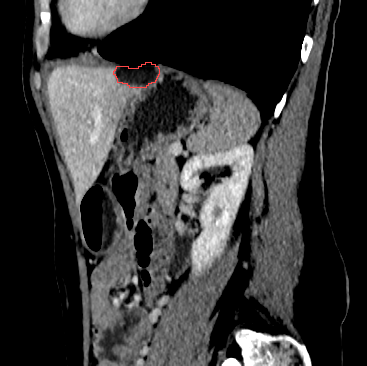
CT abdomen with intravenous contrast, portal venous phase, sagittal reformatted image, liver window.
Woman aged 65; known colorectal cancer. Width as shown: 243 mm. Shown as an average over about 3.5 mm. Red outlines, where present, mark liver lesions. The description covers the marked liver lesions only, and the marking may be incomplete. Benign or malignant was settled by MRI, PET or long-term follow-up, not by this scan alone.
FINDINGS: Markedly hypoattenuating focal lesion in the liver, subcapsular, about 30 by 16 mm. It has about 110 HU lower attenuation than the background liver (0 versus 110 HU).
IMPRESSION: Markedly hypoattenuating focal lesion in the liver, 30 mm on this plane.
Outcome: Benign lesion.